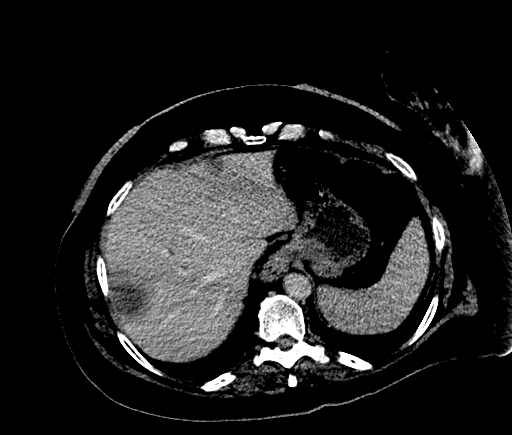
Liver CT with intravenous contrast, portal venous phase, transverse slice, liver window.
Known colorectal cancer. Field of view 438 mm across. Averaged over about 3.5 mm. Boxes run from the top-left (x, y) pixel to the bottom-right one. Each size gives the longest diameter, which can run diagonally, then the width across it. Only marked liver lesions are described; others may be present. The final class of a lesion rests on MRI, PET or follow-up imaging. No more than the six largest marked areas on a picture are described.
Findings: Two focal liver lesions are marked on this slice. (1) Round heterogeneous mass, 40 x 39 mm, in the right liver lobe, within (111, 280) to (154, 321). (2) Round hypoattenuating lesion, 14 x 13 mm, about 55 HU, in the liver, within (210, 159) to (224, 174). Lesion 1's attenuation varies from about 40 to 65 HU, relative to about 85 HU in the background liver.
Summary: Two liver lesions, the larger 40 mm on this slice.
Outcome: Both were classed as benign on MRI, PET or follow-up.